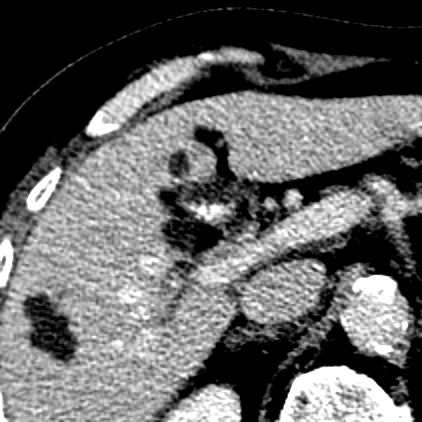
CT of the upper abdomen with intravenous contrast, portal venous phase, enlarged part of an axial slice, liver window, W 150 L 70.
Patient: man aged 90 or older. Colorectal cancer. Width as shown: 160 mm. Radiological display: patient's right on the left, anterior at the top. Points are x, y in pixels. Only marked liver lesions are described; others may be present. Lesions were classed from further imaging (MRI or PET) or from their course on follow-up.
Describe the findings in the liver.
This slice shows three marked liver lesions.
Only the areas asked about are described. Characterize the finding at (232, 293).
Hypoattenuating lesion in the liver, about 8 x 4 mm. It is too small to characterize on this CT alone. It was classed as benign on MRI, PET or follow-up.
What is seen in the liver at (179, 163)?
Hypoattenuating lesion in the liver, about 8 mm. It is under 1 cm, too small to characterize on CT. It proved benign.
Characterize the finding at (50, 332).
Oval markedly hypoattenuating focal lesion in the right liver lobe, about 27 x 16 mm. It has about 85 HU lower attenuation than the background liver (10 versus 95 HU). It is well defined. It proved to be benign.